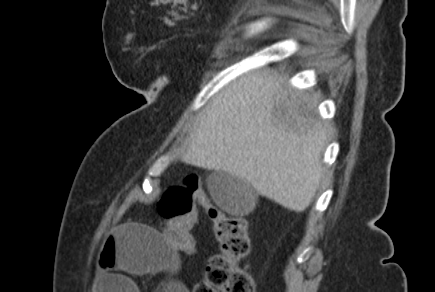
CT of the liver, portal venous phase, sagittal reformat, soft-tissue window.
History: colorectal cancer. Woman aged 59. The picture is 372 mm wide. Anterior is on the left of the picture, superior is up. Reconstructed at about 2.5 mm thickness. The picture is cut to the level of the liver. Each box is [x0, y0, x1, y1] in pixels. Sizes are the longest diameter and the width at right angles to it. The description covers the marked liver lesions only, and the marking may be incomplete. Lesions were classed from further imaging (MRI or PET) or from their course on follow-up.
Description: Hypoattenuating mass lesion in the right hepatic lobe, about 4.5 x 3.7 cm. It measures about 50 HU relative to about 80 HU in the background liver. Location on the image: [271, 91, 321, 132].
Conclusion: Hypoattenuating mass lesion of 4.5 cm in the right hepatic lobe.
Outcome: It was classed as benign on MRI, PET or follow-up.